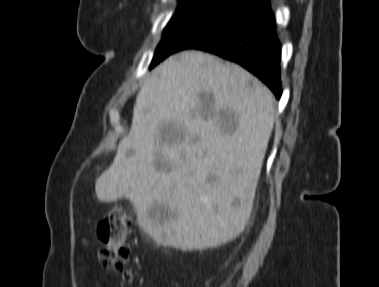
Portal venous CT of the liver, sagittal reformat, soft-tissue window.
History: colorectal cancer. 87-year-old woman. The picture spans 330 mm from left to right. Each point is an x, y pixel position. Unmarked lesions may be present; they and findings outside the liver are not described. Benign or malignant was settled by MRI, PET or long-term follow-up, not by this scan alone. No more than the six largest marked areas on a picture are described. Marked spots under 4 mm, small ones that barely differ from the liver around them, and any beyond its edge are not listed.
- Findings: At least 11 marked areas are seen in the liver on this plane. Some of them join outside this plane. (1) 4.7 x 3.1 cm heterogeneous lesion in the right hepatic lobe, at (225, 117). (2) 3.9 x 2.6 cm heterogeneous lesion in the right hepatic lobe, mostly 20 to 60 HU, at (162, 214). (3) 4.1 x 2.6 cm hypoattenuating lesion in the right lobe, at (172, 132). (4) Heterogeneous lesion, 2.1 x 1.7 cm, mostly 25 to 60 HU, in the right lobe, at (164, 163). (5) 1.2 x 1.1 cm round hypoattenuating lesion in the right liver lobe, at (212, 177). (6) Hypoattenuating focal lesion, 1.1 x 0.7 cm, in the right liver lobe, at (128, 152).
- Appearance: Area 1 measures mostly 25 to 50 HU, relative to about 80 HU in the background liver.
- Impression: Multiple liver lesions in the right lobe, up to 4.7 cm here.
- Outcome: MRI, PET or follow-up imaging showed all of them to be malignant.